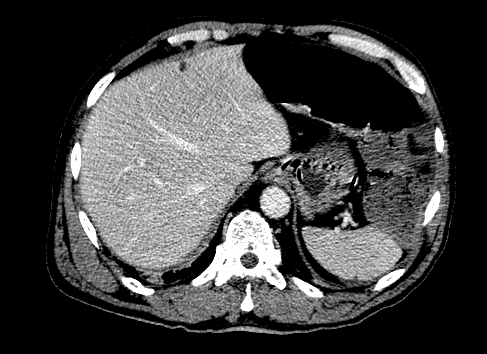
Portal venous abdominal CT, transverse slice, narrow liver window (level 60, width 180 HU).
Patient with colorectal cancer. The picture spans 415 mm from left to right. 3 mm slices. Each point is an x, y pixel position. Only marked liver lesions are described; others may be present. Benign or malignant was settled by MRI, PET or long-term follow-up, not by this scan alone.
{"findings": "There is an ovoid markedly hypoattenuating focal lesion in the liver, measuring about 11 x 6 mm.", "appearance": "It measures about 15 HU relative to about 85 HU in the background liver. It is well circumscribed.", "position": "(182, 65).", "impression": "Ovoid markedly hypoattenuating focal lesion in the liver, up to 11 mm here.", "outcome": "On further imaging or long-term follow-up, it proved benign."}